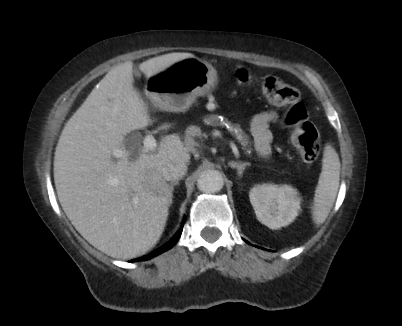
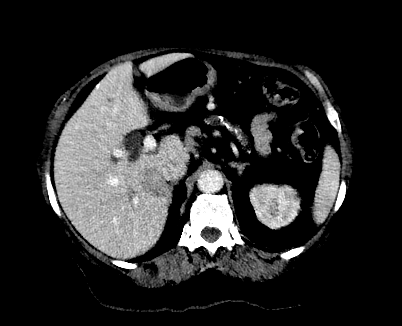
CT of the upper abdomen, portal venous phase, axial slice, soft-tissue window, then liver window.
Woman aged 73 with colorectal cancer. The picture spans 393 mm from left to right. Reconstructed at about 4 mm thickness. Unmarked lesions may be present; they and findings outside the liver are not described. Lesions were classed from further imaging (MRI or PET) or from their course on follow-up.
Description: Ovoid mildly hypoattenuating mass in the liver, about 32 x 20 mm. It measures about 70 HU relative to about 85 HU in the background liver.
Conclusion: Ovoid mildly hypoattenuating mass in the liver, up to 32 mm here.
Outcome: On further imaging or long-term follow-up, it proved benign.